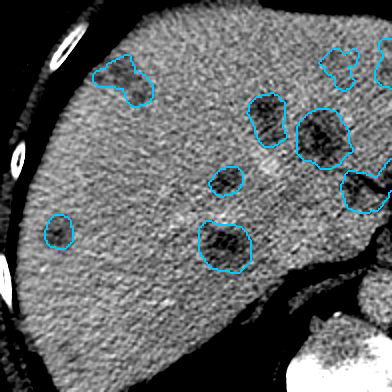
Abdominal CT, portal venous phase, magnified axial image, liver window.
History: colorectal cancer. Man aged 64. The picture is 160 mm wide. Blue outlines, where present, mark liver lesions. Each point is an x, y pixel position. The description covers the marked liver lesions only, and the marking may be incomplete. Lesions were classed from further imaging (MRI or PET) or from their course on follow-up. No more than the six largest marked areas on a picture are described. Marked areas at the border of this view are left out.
{"findings": "At least seven marked liver lesions are seen on this slice. (1) Round heterogeneous lesion, 24 by 21 mm, in the left lobe, at (322, 138). (2) Ovoid heterogeneous lesion, 24 by 18 mm, mostly 30 to 65 HU, in the liver, at (225, 247). (3) Hypoattenuating lesion, 26 by 18 mm, about 75 HU, in the liver, at (138, 90). (4) Oval hypoattenuating lesion, 22 by 14 mm, about 60 HU, in the liver, at (267, 113). (5) 17 by 13 mm mildly hypoattenuating lesion in the left hepatic lobe, about 90 HU, at (336, 63). (6) 14 by 11 mm hypoattenuating focal lesion in the right hepatic lobe, about 65 HU, at (59, 234).", "appearance": "Most of lesion 1 measures between 35 and 65 HU, relative to about 100 HU in the background liver.", "impression": "Multiple liver lesions in both lobes, up to 26 mm here.", "outcome": "On further imaging or long-term follow-up, all of them proved benign."}